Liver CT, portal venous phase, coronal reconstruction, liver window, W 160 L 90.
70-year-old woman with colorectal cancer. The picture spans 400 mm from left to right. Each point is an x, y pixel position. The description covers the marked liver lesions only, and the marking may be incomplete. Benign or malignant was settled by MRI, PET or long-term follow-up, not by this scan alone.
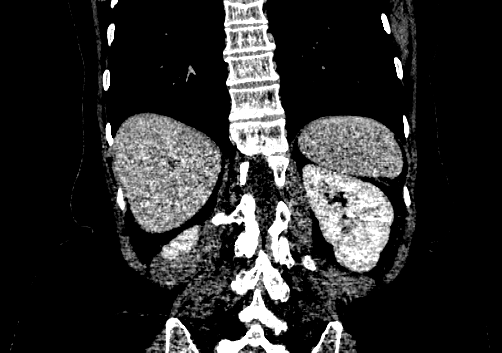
Liver: This plane shows a hypoattenuating focal lesion of about 1.3 x 1.0 cm in the right liver lobe. Its attenuation is about 55 HU; the background liver is about 105 HU. Location on the image: (172, 163).
Impression: Hypoattenuating focal lesion of 1.3 cm in the right liver lobe.
Final class: It proved malignant.